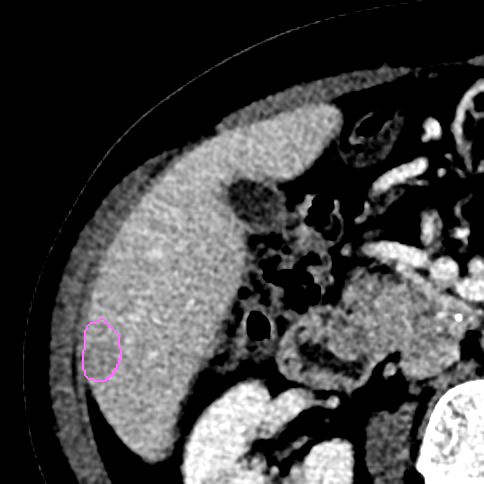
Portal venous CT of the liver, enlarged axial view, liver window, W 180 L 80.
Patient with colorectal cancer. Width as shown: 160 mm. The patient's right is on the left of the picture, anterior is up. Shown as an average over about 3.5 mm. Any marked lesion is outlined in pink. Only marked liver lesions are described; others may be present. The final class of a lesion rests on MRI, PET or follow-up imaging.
An ovoid mildly hypoattenuating lesion is seen in the right lobe; it measures about 20 x 12 mm on this slice. Its attenuation is about 90 HU; the background liver is about 105 HU. It was classed as malignant on MRI, PET or follow-up.